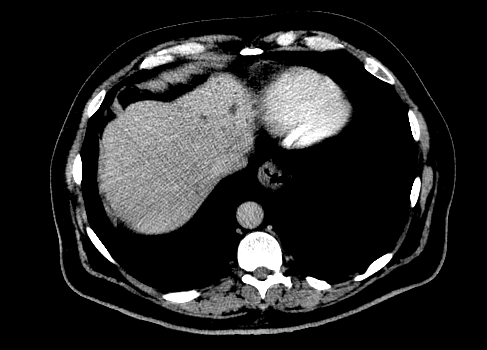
CT of the upper abdomen, series of 6 axial images, cranial to caudal, liver window, W 180 L 40.
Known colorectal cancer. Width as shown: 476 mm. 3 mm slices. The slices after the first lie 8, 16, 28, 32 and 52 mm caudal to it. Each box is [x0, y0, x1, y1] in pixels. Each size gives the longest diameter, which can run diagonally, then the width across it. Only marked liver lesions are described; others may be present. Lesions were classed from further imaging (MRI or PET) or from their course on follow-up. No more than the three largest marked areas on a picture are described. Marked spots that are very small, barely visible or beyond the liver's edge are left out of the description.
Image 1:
At least two marked liver lesions are seen on this slice. (1) 1.2 x 1.0 cm markedly hypoattenuating lesion in the left lobe, within [227, 104, 237, 116]. (2) 0.9 x 0.6 cm hypoattenuating lesion in the liver, within [199, 115, 207, 121]. Lesion 2 is under 1 cm, too small to characterize on CT. Lesion 1 has about 55 HU lower attenuation than the background liver (15 versus 70 HU).
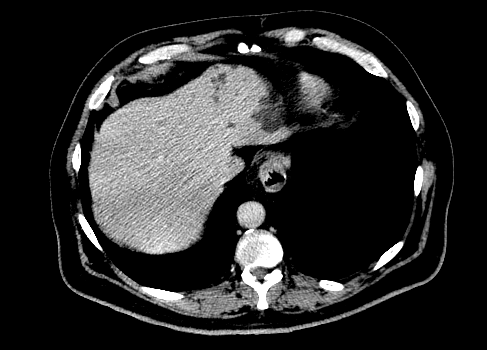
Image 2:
This slice shows at least seven marked areas in the liver. Areas 2 and 3 are parts of one outlined lesion. (1) Markedly hypoattenuating focal lesion, 4.0 x 2.8 cm, in the left liver lobe, subcapsular, within [252, 96, 281, 135]. (2) 1.9 x 1.2 cm hypoattenuating lesion in the liver, about 20 HU, within [209, 71, 226, 84]. (3) Hypoattenuating focal lesion, 0.8 cm, in the liver, within [212, 96, 218, 103]. Area 1 has about 60 HU lower attenuation than the background liver (5 versus 65 HU). Its margin is well defined.
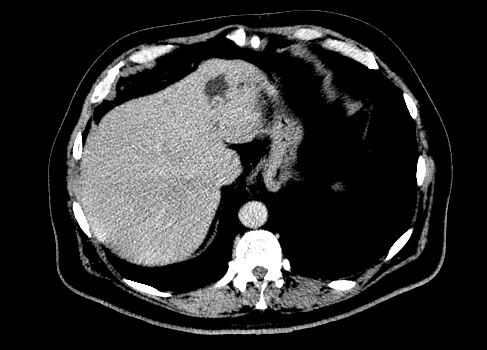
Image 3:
At least two marked liver lesions are seen on this slice. (1) 3.3 x 2.5 cm markedly hypoattenuating lesion in the liver, within [203, 74, 230, 103]. (2) 1.0 x 0.6 cm hypoattenuating lesion in the left lobe, within [236, 82, 244, 89]. Lesion 1 has about 65 HU lower attenuation than the background liver (5 versus 70 HU). It is well circumscribed.
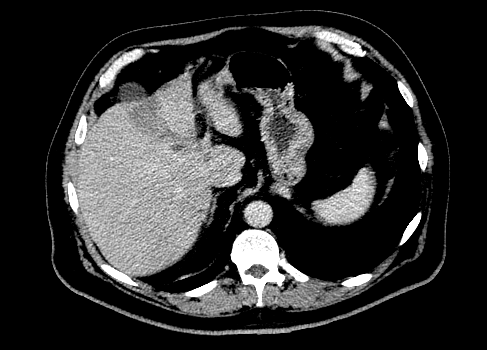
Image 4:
A hypoattenuating focal lesion is seen in the liver; it measures about 0.9 cm on this slice. It is too small to characterize. It lies within [204, 153, 211, 161].
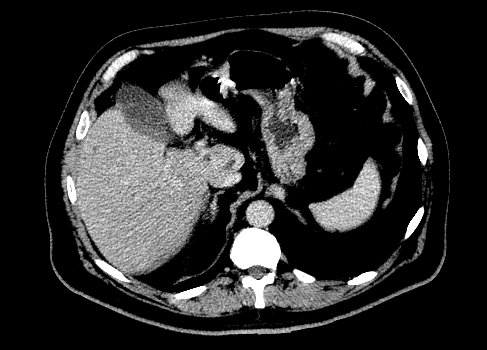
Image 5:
At least three marked liver lesions are seen on this slice. (1) Ovoid hypoattenuating lesion, 1.2 x 0.8 cm, in the liver, within [225, 160, 235, 169]. (2) Hypoattenuating focal lesion, 0.8 cm, in the liver, within [204, 154, 210, 160]. (3) 0.6 cm hypoattenuating lesion in the right lobe, within [93, 145, 98, 150]. Lesions 2 and 3 are too small to characterize. Lesion 1 has about 45 HU lower attenuation than the background liver (25 versus 70 HU).
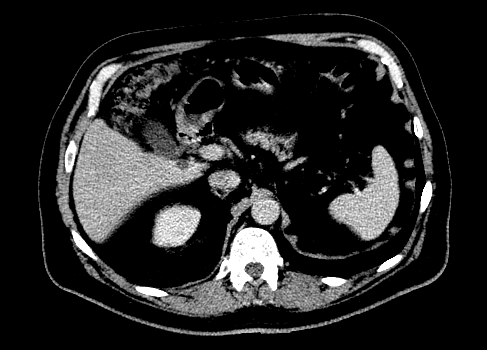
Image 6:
There is an oval hypoattenuating lesion in the right lobe, in its inferior part, subcapsular, measuring about 1.3 x 1.0 cm. It measures about 20 HU relative to about 75 HU in the background liver. Location on the image: [174, 160, 187, 169].
IMPRESSION: More than 15 liver lesions are marked in the scan in both lobes. Across all its slices, the largest by volume extends 2.8 cm transverse, 3.4 cm anteroposterior and 2.4 cm craniocaudal, with a volume of about 6.4 mL.
Outcome: On further imaging or long-term follow-up, all of them proved benign.